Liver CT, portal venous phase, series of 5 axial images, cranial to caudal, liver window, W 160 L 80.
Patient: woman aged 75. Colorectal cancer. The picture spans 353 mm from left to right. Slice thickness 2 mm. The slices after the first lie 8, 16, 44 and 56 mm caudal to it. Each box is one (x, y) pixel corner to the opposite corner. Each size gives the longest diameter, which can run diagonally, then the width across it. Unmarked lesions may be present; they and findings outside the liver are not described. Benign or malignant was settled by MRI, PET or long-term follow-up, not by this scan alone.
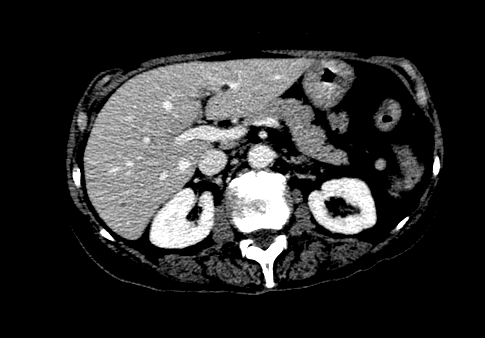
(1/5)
Two focal liver lesions are marked on this slice. (1) Hypoattenuating focal lesion, 7 mm, in the liver, within (221, 84) to (229, 92). (2) 5 mm hypoattenuating focal lesion in the right lobe, posteriorly, within (120, 203) to (125, 208). They are under 1 cm, too small to characterize on CT. Both were classed as benign on MRI, PET or follow-up.
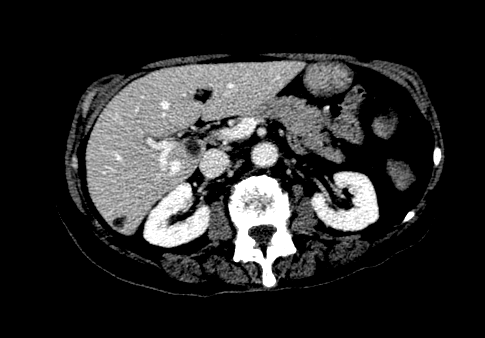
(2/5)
Two focal liver lesions are marked on this slice. (1) 12 x 10 mm hypoattenuating focal lesion in the liver, with the slice passing through its superior margin, within (185, 138) to (199, 155). (2) 13 x 9 mm oval hypoattenuating lesion in the right lobe, posteriorly, subcapsular, within (112, 215) to (127, 228). Lesion 1's attenuation is about 25 HU; the background liver is about 95 HU. Both proved benign.
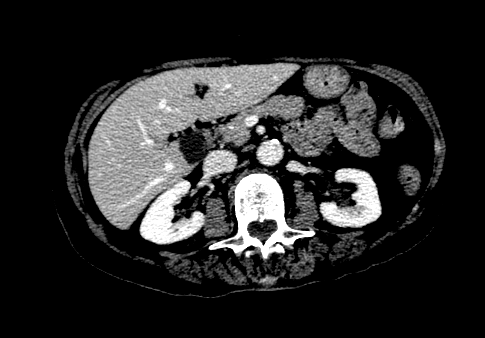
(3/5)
This slice shows a markedly hypoattenuating lesion of about 25 x 21 mm in the liver. Its attenuation is about 10 HU; the background liver is about 100 HU. Position: (180, 130) to (206, 163). It proved benign.
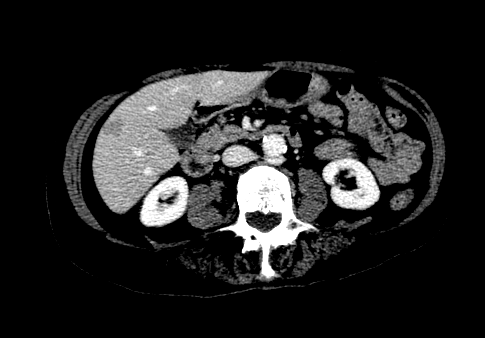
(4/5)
An ovoid mildly hypoattenuating focal lesion is seen in the right hepatic lobe; it measures about 15 x 11 mm on this slice. It measures about 85 HU relative to about 105 HU in the background liver. Position: (104, 120) to (122, 135). It proved malignant.
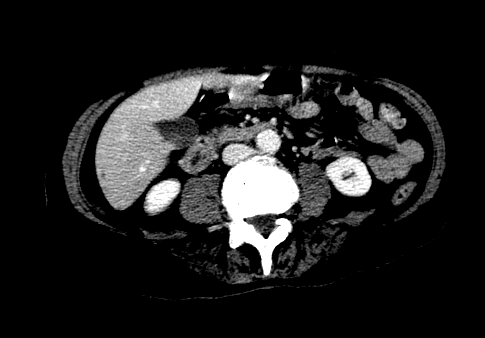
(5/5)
Hypoattenuating focal lesion in the right hepatic lobe, inferiorly, about 5 mm. It is too small to characterize on this CT alone. Location on the image: (100, 172) to (105, 178). It proved benign.
IMPRESSION: Six marked liver lesions are seen on these slices. The largest has a longest axial diameter of 25 mm over all slices and a craniocaudal extent of 20 mm; its volume is about 4.3 mL.
Outcome: Of these, one was classed as malignant and five as benign.